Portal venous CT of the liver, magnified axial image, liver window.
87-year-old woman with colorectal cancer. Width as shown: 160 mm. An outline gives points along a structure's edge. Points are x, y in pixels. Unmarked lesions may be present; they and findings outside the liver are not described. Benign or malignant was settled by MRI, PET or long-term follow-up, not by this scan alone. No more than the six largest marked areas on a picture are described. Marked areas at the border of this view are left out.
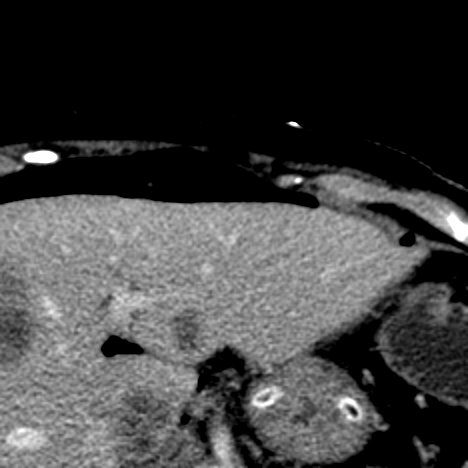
FINDINGS: This slice shows at least two marked liver lesions. (1) Oval hypoattenuating lesion, 26 by 19 mm, in the liver, outline (136, 392) (163, 396) (173, 408) (169, 433) (165, 434) (155, 455) (143, 461) (130, 461) (120, 455) (120, 420) (124, 408) (128, 407) (130, 396). (2) Rounded hypoattenuating lesion, 14 by 12 mm, about 50 HU, in the left lobe, outline (184, 312) (197, 312) (203, 320) (205, 339) (197, 351) (182, 351) (174, 345) (172, 322). Lesion 1 measures about 50 HU relative to about 85 HU in the background liver.
Impression: Multiple liver lesions, up to 26 mm here.
Outcome: Both proved malignant.